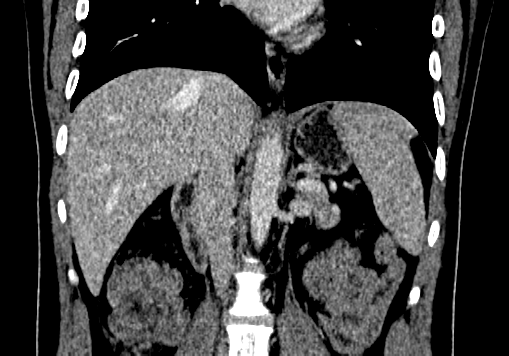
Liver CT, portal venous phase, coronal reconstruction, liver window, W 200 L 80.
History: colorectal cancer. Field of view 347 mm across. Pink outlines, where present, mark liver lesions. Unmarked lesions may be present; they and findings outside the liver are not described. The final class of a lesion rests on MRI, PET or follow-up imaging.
No focal liver lesion is marked on this plane.